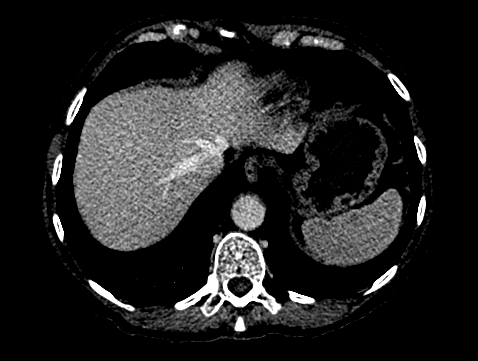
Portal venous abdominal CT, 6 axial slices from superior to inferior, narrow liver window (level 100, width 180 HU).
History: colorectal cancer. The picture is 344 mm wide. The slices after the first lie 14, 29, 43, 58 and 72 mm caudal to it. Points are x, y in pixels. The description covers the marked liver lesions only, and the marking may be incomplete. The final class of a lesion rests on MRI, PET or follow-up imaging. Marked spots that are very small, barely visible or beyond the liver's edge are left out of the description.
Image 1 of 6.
No liver lesion is outlined on this slice. The liver measures about 105 HU.
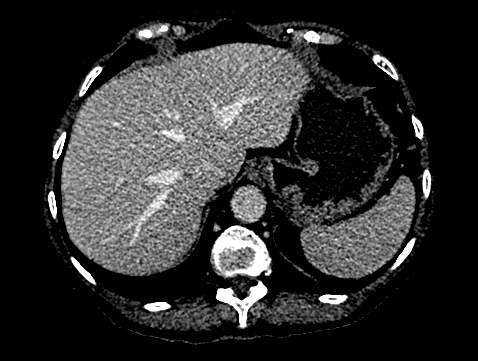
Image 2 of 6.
No focal lesion was marked in the liver shown. Liver attenuation is about 105 HU.
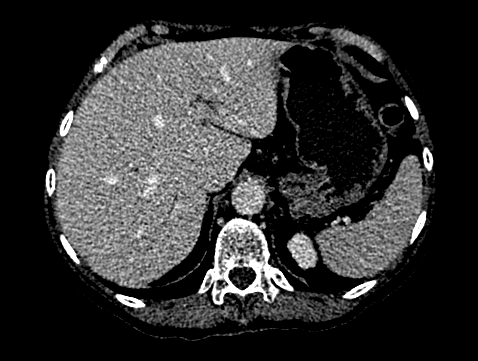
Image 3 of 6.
No liver lesion was outlined on this slice. Liver attenuation is about 105 HU.
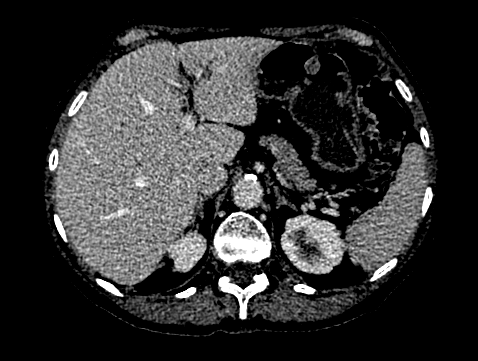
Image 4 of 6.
No focal liver lesion is marked on this slice. The liver measures about 105 HU.
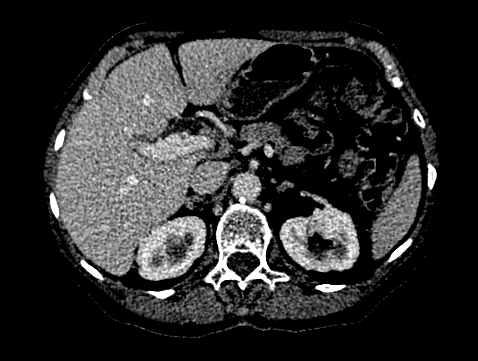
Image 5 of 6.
No liver lesion is outlined on this slice. The liver measures about 110 HU.
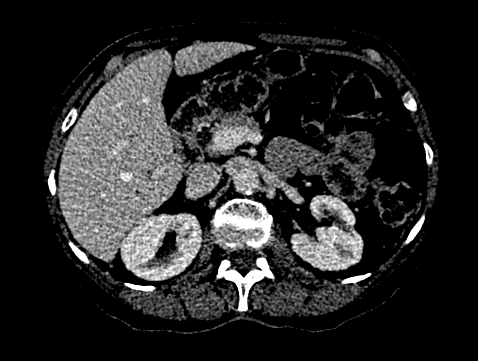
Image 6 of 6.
No liver lesion is outlined on this slice. Liver attenuation is about 110 HU.
Impression: No focal liver lesion is marked in this scan.